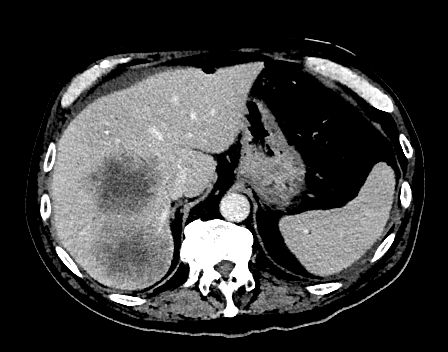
CT abdomen, portal venous phase, transverse slice, liver window.
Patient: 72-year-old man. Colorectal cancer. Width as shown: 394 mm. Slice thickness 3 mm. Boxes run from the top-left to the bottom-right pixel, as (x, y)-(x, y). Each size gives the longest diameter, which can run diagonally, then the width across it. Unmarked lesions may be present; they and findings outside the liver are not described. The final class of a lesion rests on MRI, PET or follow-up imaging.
This slice shows two marked areas that are joined on neighboring slices. (1) Heterogeneous lesion, 70 x 55 mm, in the right liver lobe, within (90, 220)-(168, 281). (2) 69 x 57 mm heterogeneous mass lesion in the right hepatic lobe, mostly 25 to 50 HU, within (89, 153)-(160, 215). Most of part 1 measures between 30 and 60 HU, relative to about 70 HU in the background liver. On further imaging or long-term follow-up, the lesion proved malignant.